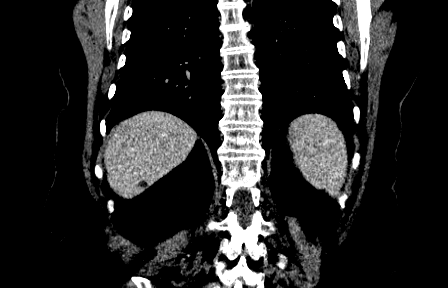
CT of the liver, portal venous phase, coronal reformat, narrow liver window (level 70, width 180 HU).
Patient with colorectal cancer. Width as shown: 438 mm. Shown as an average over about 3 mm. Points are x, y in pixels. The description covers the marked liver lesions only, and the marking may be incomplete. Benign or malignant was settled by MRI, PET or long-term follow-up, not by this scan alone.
Description: A markedly hypoattenuating focal lesion is seen in the right hepatic lobe, in its inferior part, subcapsular; it measures about 12 x 8 mm on this plane. It measures about 0 HU relative to about 85 HU in the background liver. It is well circumscribed. Location on the image: (142, 184).
Conclusion: Markedly hypoattenuating focal lesion in the right hepatic lobe, up to 12 mm here.
Outcome: MRI, PET or follow-up imaging showed it to be benign.